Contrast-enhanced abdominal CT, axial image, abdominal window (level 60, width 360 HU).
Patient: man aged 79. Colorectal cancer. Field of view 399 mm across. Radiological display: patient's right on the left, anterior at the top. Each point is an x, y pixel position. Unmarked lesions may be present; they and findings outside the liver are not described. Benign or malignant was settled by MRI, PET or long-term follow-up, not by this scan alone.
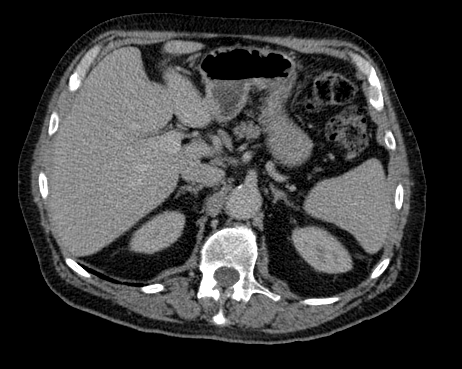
{"findings": "No liver lesion was outlined on this slice."}